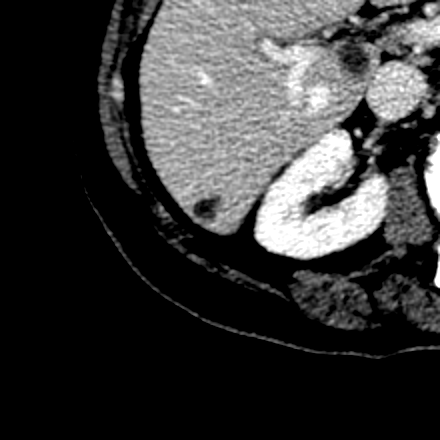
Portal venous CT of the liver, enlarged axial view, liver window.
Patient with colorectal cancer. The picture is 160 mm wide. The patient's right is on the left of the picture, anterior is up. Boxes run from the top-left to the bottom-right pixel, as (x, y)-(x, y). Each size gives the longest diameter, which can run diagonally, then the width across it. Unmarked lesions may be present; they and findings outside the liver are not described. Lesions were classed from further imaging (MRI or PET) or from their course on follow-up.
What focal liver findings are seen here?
This slice shows two marked liver lesions.
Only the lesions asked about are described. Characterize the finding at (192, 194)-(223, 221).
Markedly hypoattenuating lesion in the right lobe, posteriorly, subcapsular, about 13 by 9 mm. It measures about 20 HU relative to about 100 HU in the background liver. It is well defined. It proved to be benign.
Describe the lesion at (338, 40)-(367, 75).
Hypoattenuating lesion in the liver, about 13 by 10 mm. This is a slice through the superior margin of the lesion. Its attenuation is about 25 HU; the background liver is about 95 HU. It was classed as benign.